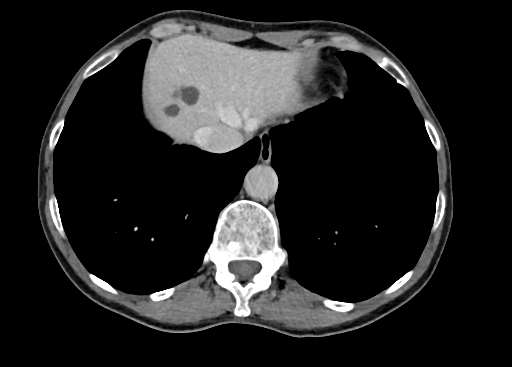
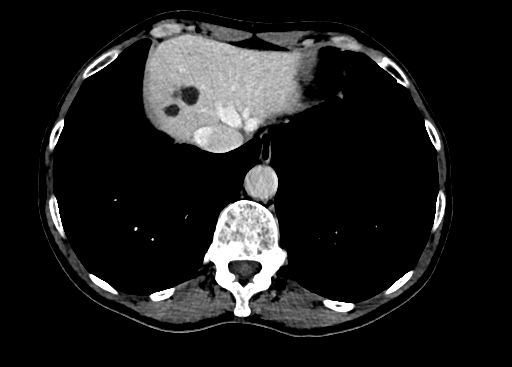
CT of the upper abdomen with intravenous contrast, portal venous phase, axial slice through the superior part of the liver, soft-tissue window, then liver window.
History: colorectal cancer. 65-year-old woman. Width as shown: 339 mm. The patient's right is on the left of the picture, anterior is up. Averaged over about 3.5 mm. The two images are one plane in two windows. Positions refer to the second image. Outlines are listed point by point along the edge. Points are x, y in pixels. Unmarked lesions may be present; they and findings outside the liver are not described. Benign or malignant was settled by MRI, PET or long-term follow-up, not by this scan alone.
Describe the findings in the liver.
Irregular hypoattenuating focal lesion in the liver, near the hepatic dome, about 2.8 x 1.7 cm.
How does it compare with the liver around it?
It measures about 10 HU relative to about 115 HU in the background liver. It is well defined.
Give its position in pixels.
Outline: (183, 85) (193, 85) (199, 90) (199, 100) (195, 105) (191, 106) (178, 100) (176, 102) (179, 107) (178, 115) (167, 116) (165, 113) (165, 107) (174, 102) (174, 90) (182, 87).
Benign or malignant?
It proved benign.